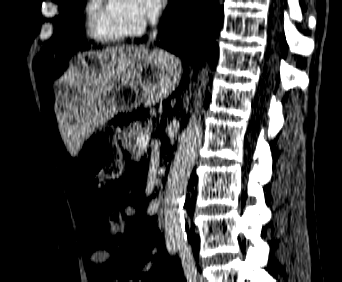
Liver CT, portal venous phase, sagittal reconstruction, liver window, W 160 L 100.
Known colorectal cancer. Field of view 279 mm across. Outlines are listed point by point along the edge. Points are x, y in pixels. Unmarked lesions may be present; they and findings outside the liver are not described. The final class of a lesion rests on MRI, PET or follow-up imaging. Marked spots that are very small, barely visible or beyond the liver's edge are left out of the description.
Findings: At least three marked areas are seen in the liver on this plane. Areas 2 and 3 join outside this plane. (1) 50 by 26 mm hypoattenuating mass lesion mainly in the left lobe, outline 147,64 155,64 160,69 158,82 143,83 144,97 138,104 132,104 127,109 121,109 116,104 112,104 106,97 106,93 111,90 115,81 133,81 135,76 140,78 143,66. (2) Rounded mildly hypoattenuating lesion, 30 by 26 mm, in the left hepatic lobe, outline 67,78 76,78 77,82 80,83 81,86 82,91 81,102 80,104 77,105 75,112 68,112 67,109 59,109 57,104 55,90 56,83 57,81 66,81. (3) 28 by 20 mm hypoattenuating focal lesion in the left lobe, subcapsular, outline 84,51 95,51 95,53 98,54 100,60 102,61 101,70 99,70 98,72 79,72 78,70 74,70 73,68 71,68 70,61 73,54 83,54. Area 1 has about 45 HU lower attenuation than the background liver (55 versus 100 HU).
Summary: Multiple liver lesions, up to 50 mm here. All are hypoattenuating to the liver.
Outcome: On further imaging or long-term follow-up, all of them proved benign.